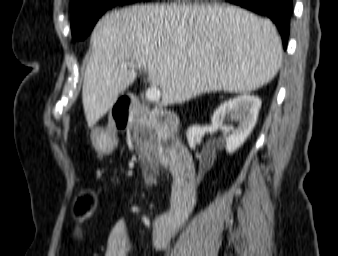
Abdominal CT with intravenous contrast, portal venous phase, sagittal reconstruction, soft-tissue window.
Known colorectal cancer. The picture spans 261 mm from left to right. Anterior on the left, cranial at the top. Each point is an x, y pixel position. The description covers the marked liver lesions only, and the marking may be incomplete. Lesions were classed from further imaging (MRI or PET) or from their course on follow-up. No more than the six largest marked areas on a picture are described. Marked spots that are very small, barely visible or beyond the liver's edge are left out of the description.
Liver: No focal liver lesion is marked on this plane. Liver attenuation is about 105 HU.